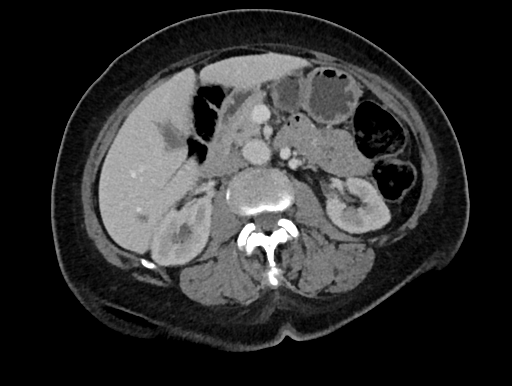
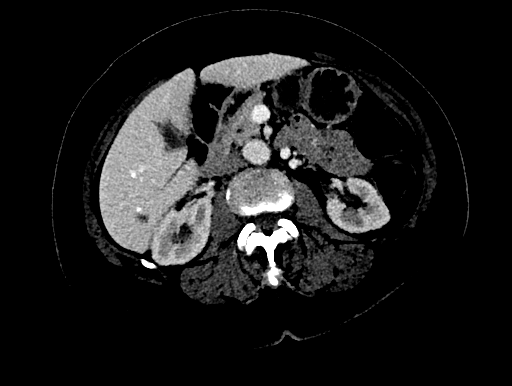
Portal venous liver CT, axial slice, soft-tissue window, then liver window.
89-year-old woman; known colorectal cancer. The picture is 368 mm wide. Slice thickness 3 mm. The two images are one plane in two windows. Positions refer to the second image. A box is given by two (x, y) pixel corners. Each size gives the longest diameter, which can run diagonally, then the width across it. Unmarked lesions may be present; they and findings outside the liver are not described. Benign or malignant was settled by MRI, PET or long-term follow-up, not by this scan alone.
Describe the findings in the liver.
There is a hypoattenuating lesion in the right hepatic lobe, measuring about 7 mm.
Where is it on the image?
It lies within (138, 214)-(147, 221).
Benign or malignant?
Benign lesion.